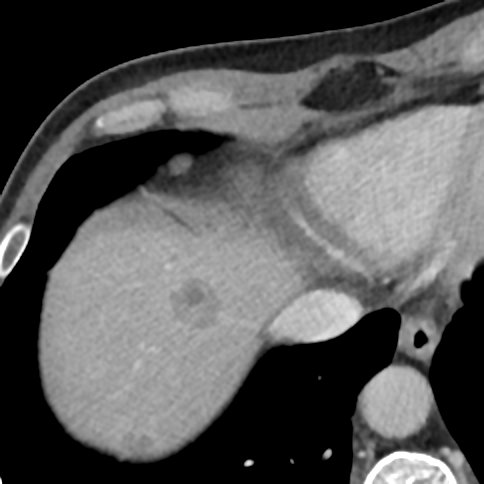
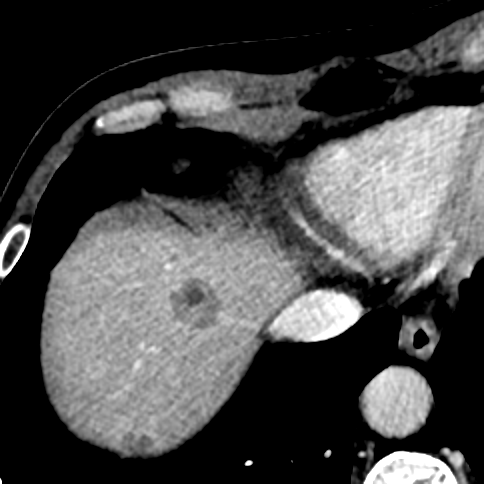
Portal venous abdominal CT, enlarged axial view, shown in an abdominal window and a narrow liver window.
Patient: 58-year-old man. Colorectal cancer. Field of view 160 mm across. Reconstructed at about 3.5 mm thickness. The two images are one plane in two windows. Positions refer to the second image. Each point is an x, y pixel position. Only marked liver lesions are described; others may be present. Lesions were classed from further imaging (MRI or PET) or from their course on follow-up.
FINDINGS: Two focal liver lesions are marked on this slice. (1) 2.1 x 1.9 cm round heterogeneous lesion in the right hepatic lobe, at (197, 301). (2) Hypoattenuating focal lesion, 1.3 x 1.0 cm, in the right lobe, subcapsular, at (135, 443). Lesion 1 measures mostly 60 to 90 HU, relative to about 105 HU in the background liver.
Summary: Two liver lesions in the right lobe, the larger 2.1 cm on this slice.
Outcome: On further imaging or long-term follow-up, both proved malignant.